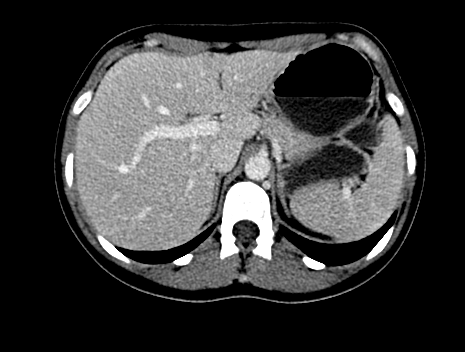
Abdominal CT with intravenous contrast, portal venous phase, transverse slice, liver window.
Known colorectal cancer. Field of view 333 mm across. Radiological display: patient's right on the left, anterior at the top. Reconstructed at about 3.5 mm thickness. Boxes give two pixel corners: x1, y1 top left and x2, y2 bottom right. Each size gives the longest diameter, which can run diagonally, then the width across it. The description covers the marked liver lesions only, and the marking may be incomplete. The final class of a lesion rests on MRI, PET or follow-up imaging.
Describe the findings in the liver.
A hypoattenuating lesion is seen in the left lobe; it measures about 5 mm on this slice.
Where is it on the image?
Location on the image: x1=208 y1=52 x2=214 y2=58.
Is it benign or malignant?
It proved benign.